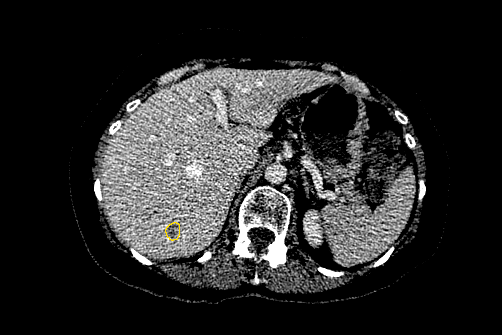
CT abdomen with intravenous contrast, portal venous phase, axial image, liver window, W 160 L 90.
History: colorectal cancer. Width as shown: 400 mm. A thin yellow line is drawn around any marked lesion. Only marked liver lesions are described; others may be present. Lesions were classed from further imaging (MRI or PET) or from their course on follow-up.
Findings: Hypoattenuating lesion in the right liver lobe, posteriorly, about 13 by 10 mm. It has about 30 HU lower attenuation than the background liver (75 versus 105 HU).
Impression: Hypoattenuating lesion in the right liver lobe, 13 mm on this slice.
Final class: Malignant.